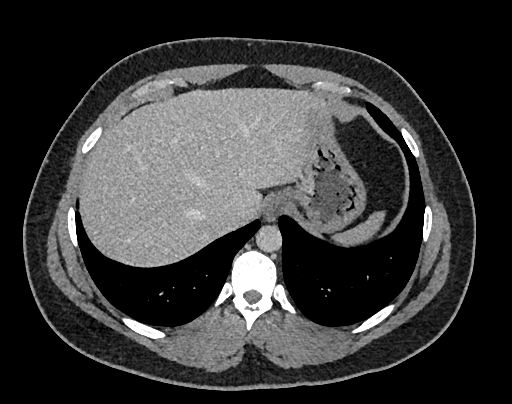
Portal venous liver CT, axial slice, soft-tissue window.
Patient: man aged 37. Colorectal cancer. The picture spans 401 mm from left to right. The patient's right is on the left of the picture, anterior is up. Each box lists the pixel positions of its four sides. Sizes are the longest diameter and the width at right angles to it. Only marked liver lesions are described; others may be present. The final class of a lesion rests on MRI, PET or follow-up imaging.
No focal lesion was marked in the liver shown.